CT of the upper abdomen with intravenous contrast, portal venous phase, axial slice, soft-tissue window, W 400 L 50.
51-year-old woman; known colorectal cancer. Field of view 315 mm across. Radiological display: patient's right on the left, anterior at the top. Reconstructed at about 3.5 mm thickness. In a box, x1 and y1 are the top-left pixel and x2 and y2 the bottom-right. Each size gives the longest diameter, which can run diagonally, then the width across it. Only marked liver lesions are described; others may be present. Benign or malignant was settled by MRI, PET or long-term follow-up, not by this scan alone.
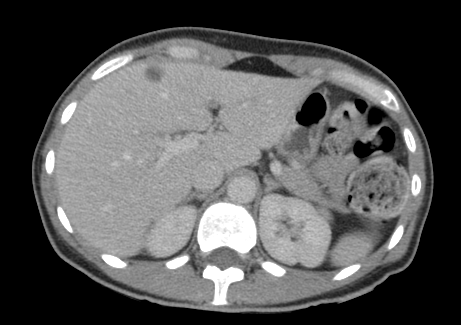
This slice shows a rounded hypoattenuating lesion of about 12 x 12 mm in the liver. It measures about 35 HU relative to about 110 HU in the background liver. Its bounding box is x1=146 y1=64 x2=163 y2=80. It proved benign.